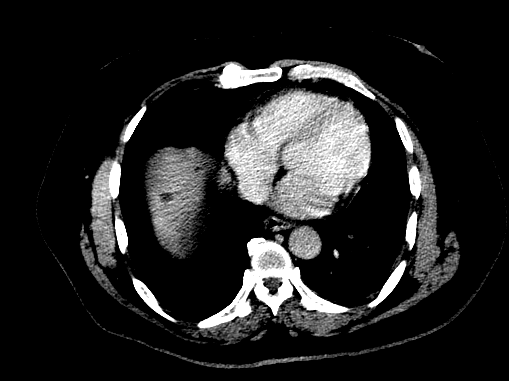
Abdominal CT, portal venous phase, axial, coronal and sagittal views through a lesion, narrow liver window (level 60, width 150 HU).
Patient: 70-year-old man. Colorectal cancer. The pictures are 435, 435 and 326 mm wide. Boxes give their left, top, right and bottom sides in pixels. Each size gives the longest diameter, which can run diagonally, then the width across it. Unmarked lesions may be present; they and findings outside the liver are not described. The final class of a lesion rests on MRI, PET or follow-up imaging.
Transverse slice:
There is an ovoid hypoattenuating focal lesion in the right hepatic lobe, near the hepatic dome, measuring about 14 x 10 mm. Its attenuation is about 20 HU; the adjacent liver is about 65 HU. It lies within left=157, top=192, right=173, bottom=203.
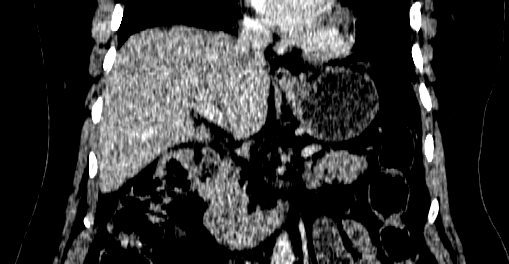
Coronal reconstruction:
13 x 4 mm. Its bounding box is left=157, top=26, right=171, bottom=29.
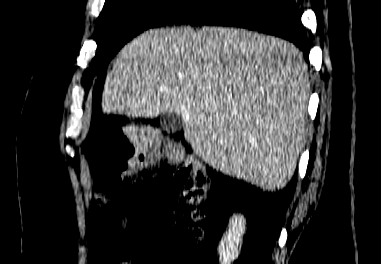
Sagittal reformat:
10 x 4 mm. It lies within left=192, top=26, right=202, bottom=29.
IMPRESSION: The lesion has a longest axial diameter of 14 mm over all slices and a craniocaudal extent of 4 mm; its volume is about 0.45 mL.
Outcome: MRI, PET or follow-up imaging showed it to be benign.